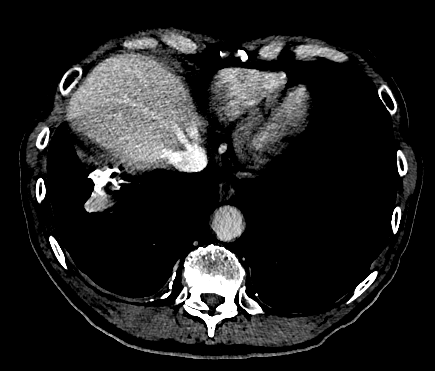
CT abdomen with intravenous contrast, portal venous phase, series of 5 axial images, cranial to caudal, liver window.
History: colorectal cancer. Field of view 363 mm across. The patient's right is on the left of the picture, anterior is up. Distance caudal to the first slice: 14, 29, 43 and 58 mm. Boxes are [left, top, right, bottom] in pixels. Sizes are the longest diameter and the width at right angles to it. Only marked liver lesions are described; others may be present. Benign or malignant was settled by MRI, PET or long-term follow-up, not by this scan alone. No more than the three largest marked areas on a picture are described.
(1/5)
No liver lesion is outlined on this slice. The liver measures about 110 HU.
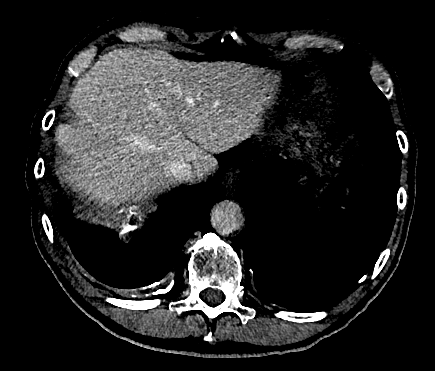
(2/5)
No liver lesion is outlined on this slice. Liver attenuation is about 95 HU.
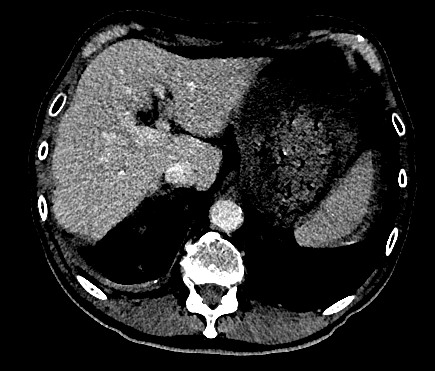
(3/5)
No liver lesion was outlined on this slice. Liver attenuation is about 100 HU.
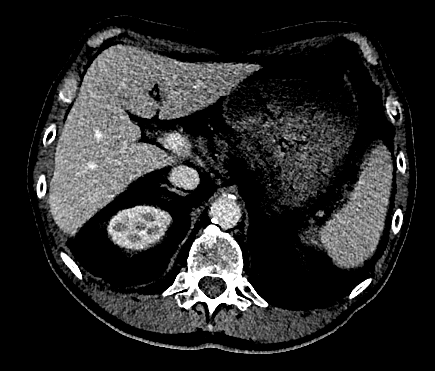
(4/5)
No liver lesion is outlined on this slice. Liver attenuation is about 100 HU.
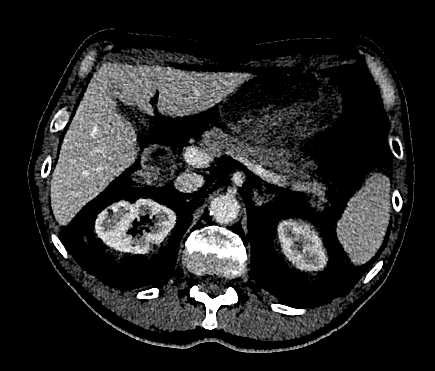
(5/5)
No liver lesion was outlined on this slice. Liver attenuation is about 100 HU.
Summary: No liver lesion was marked on any slice.